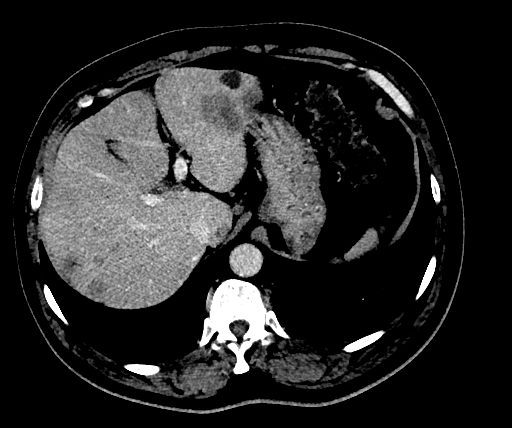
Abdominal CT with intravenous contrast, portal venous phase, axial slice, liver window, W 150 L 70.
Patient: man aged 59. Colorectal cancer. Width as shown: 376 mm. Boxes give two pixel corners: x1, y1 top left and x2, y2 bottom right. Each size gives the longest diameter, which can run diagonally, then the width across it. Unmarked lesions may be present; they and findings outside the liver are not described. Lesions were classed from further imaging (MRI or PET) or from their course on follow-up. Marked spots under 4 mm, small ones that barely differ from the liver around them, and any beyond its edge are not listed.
{"findings": "At least six marked liver lesions are seen on this slice. (1) 35 by 23 mm oval hypoattenuating lesion in the left lobe, within x1=200 y1=95 x2=240 y2=131. (2) Markedly hypoattenuating focal lesion, 16 by 13 mm, about 10 HU, in the left lobe, subcapsular, within x1=220 y1=70 x2=241 y2=87. (3) Oval hypoattenuating lesion, 17 by 12 mm, about 40 HU, in the left lobe, within x1=241 y1=91 x2=258 y2=114. (4) Ovoid hypoattenuating lesion, 16 by 12 mm, about 50 HU, in the right hepatic lobe, posteriorly, with the slice passing through its superior margin, within x1=64 y1=252 x2=81 y2=272. (5) 15 by 12 mm ovoid mildly hypoattenuating focal lesion in the right hepatic lobe, posteriorly, about 60 HU, within x1=87 y1=278 x2=106 y2=295. (6) 11 by 8 mm oval hypoattenuating focal lesion in the liver, about 65 HU, within x1=216 y1=226 x2=229 y2=236.", "appearance": "Lesion 1 has about 25 HU lower attenuation than the background liver (55 versus 80 HU).", "impression": "Multiple liver lesions in both lobes, up to 35 mm here. All are hypoattenuating to the liver.", "outcome": "Lesions 1, 3, 4, 5 and 6 were malignant; lesion 2 was benign."}